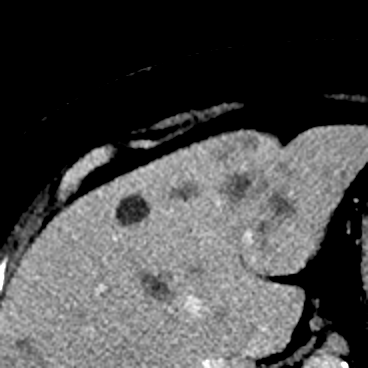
CT of the upper abdomen, portal venous phase, zoomed axial slice, liver window.
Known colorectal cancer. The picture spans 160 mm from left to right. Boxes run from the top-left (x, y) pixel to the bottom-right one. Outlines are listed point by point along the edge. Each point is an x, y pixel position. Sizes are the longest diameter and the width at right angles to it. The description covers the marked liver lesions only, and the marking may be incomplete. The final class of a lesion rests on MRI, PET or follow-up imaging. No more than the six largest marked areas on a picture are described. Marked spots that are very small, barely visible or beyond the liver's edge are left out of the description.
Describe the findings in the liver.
At least four marked liver lesions are seen on this slice. (1) 35 by 16 mm heterogeneous mass in the left hepatic lobe, outline 252,172 259,174 267,182 270,192 277,192 295,202 297,213 291,219 274,219 268,209 267,197 256,197 241,203 232,203 230,198 226,197 224,184 230,176. (2) 16 by 13 mm markedly hypoattenuating focal lesion in the liver, within (118, 196) to (151, 225). (3) Ovoid hypoattenuating lesion, 14 by 10 mm, in the liver, within (140, 274) to (169, 297). (4) Hypoattenuating lesion, 9 by 7 mm, in the liver, within (176, 184) to (195, 199). Lesion 4 is too small to characterize.
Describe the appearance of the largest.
Lesion 1's attenuation varies from about 40 to 65 HU, relative to about 85 HU in the background liver.
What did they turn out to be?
Malignant: lesions 1, 3 and 4. Benign: lesion 2.